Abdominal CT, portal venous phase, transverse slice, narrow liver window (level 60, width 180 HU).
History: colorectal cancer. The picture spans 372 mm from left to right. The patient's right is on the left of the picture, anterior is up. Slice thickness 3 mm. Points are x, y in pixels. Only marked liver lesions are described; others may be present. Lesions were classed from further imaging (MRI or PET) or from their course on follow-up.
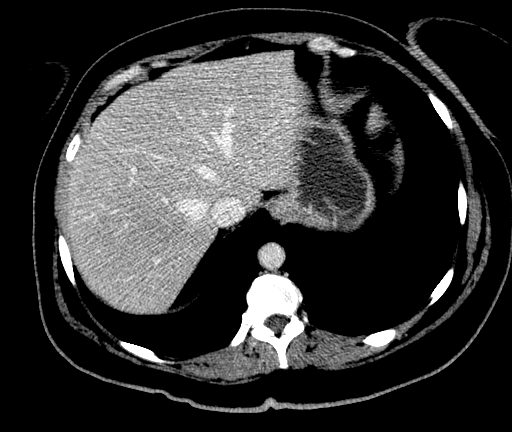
There is a mildly hypoattenuating lesion in the right liver lobe, measuring about 5 by 3 mm. It is under 1 cm, too small to characterize on CT. Location on the image: (80, 189). It was classed as benign on MRI, PET or follow-up.